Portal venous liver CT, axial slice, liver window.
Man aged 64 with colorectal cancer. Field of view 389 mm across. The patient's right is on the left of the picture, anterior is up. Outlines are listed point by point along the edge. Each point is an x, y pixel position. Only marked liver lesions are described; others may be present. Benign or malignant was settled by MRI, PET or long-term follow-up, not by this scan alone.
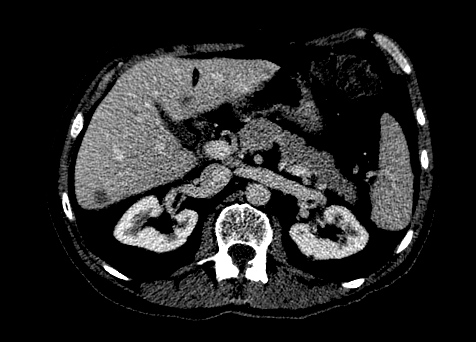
Findings: Two marked liver lesions are seen on this slice. (1) 1.0 x 0.9 cm round hypoattenuating focal lesion in the liver, outline (183, 96) (190, 97) (190, 104) (185, 107) (181, 106) (179, 102) (179, 100). (2) 0.8 cm hypoattenuating lesion in the right liver lobe, outline (98, 194) (103, 194) (106, 198) (105, 201) (99, 202) (97, 200). Lesion 1 has about 35 HU lower attenuation than the background liver (65 versus 100 HU).
Conclusion: Two liver lesions, the larger 1.0 cm on this slice.
Outcome: Both were classed as benign on MRI, PET or follow-up.